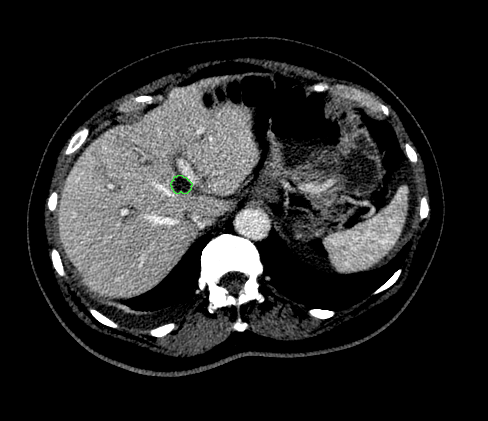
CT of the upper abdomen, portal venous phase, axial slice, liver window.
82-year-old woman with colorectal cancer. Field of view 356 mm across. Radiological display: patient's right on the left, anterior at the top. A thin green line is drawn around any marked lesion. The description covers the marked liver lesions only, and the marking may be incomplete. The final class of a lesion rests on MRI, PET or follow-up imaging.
{"findings": "This slice shows a markedly hypoattenuating lesion of about 1.5 x 1.2 cm in the liver.", "appearance": "It measures about 10 HU relative to about 100 HU in the background liver. Its margin is well defined.", "impression": "Markedly hypoattenuating lesion in the liver, 1.5 cm on this slice.", "outcome": "It was classed as benign on MRI, PET or follow-up."}